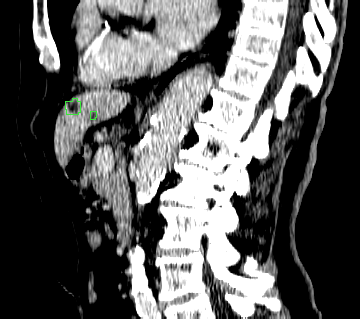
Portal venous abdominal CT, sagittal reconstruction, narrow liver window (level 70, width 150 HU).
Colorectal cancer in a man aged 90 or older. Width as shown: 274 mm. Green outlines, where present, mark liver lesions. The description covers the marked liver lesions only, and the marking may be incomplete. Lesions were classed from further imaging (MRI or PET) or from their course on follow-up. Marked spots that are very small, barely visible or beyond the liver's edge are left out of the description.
Description: There is a hypoattenuating focal lesion in the left hepatic lobe, measuring about 10 x 9 mm.
Conclusion: Hypoattenuating focal lesion in the left hepatic lobe, 10 mm on this plane.
Final class: It proved benign.